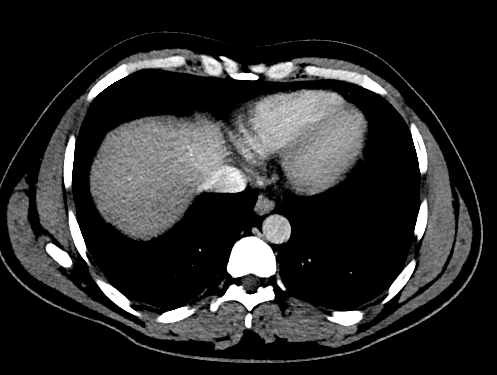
CT of the liver with intravenous contrast, portal venous phase, 4 axial slices from superior to inferior, narrow liver window (level 70, width 160 HU).
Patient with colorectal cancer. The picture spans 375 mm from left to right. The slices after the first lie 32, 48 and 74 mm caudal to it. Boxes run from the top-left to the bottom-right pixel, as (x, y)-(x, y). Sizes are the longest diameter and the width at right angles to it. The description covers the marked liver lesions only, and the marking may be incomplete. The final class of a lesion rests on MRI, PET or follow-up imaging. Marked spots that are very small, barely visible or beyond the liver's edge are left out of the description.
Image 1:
No liver lesion was outlined on this slice.
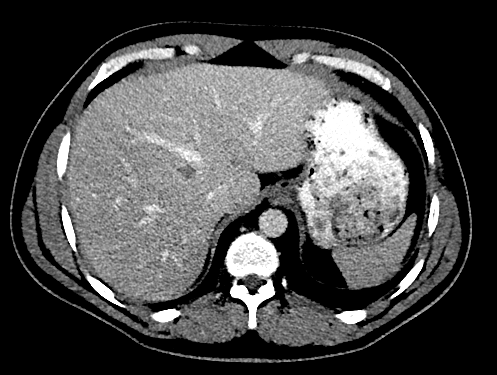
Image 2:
An ovoid hypoattenuating lesion is seen in the liver; it measures about 15 by 10 mm on this slice. It measures about 60 HU relative to about 90 HU in the background liver. Location on the image: (176, 164)-(195, 177).
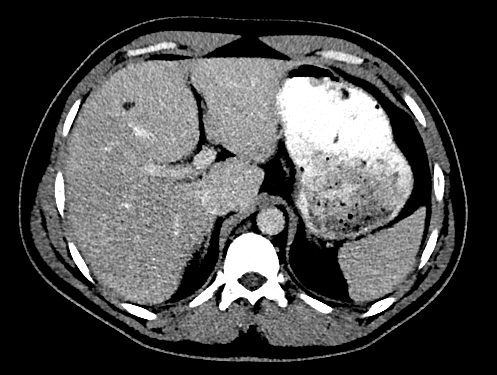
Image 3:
An elongated hypoattenuating lesion is seen in the right lobe; it measures about 11 by 5 mm on this slice. Location on the image: (122, 102)-(136, 109).
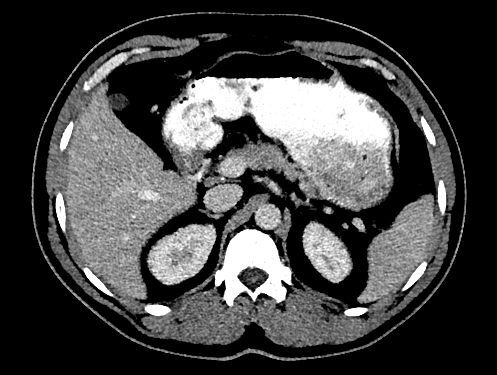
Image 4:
No focal lesion was marked in the liver shown.
Conclusion: Two marked liver lesions are seen on these slices. Over all its slices, the larger spans 15 mm transverse, 12 mm anteroposterior and 10 mm craniocaudal, volume about 0.67 mL.
Outcome: Both were benign.